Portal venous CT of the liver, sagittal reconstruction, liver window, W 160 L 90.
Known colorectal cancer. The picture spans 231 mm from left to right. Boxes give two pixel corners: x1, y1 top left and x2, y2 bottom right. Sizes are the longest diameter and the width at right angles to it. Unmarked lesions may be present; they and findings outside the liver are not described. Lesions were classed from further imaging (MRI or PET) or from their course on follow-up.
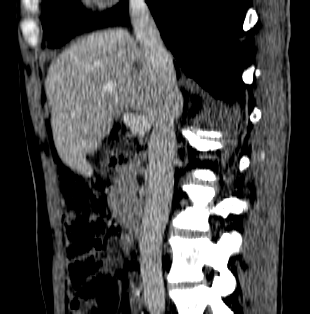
A hypoattenuating focal lesion is seen in the liver; it measures about 8 mm on this plane. Position: x1=131 y1=62 x2=141 y2=69. It proved malignant.